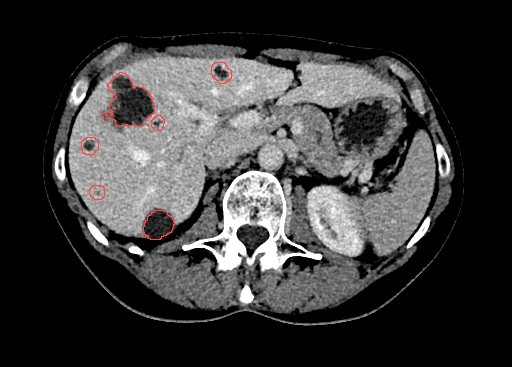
Abdominal CT, portal venous phase, transverse slice through the mid liver, liver window, W 200 L 80.
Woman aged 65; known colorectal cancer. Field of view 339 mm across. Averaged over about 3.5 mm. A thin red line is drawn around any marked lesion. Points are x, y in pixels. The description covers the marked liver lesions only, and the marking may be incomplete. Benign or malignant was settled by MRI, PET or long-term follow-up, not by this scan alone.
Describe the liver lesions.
Six marked liver lesions are seen on this slice.
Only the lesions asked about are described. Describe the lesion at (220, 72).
Ovoid markedly hypoattenuating focal lesion in the left lobe, about 1.2 x 0.8 cm. It has about 100 HU lower attenuation than the background liver (15 versus 115 HU). It is well circumscribed. It proved benign.
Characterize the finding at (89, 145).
Hypoattenuating focal lesion in the right lobe, about 0.9 cm. It is too small to characterize. On further imaging or long-term follow-up, it proved benign.
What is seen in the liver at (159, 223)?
Markedly hypoattenuating lesion in the right lobe, posteriorly, subcapsular, about 2.0 x 1.7 cm. It has about 100 HU lower attenuation than the background liver (10 versus 110 HU). It is well circumscribed. It proved to be benign.